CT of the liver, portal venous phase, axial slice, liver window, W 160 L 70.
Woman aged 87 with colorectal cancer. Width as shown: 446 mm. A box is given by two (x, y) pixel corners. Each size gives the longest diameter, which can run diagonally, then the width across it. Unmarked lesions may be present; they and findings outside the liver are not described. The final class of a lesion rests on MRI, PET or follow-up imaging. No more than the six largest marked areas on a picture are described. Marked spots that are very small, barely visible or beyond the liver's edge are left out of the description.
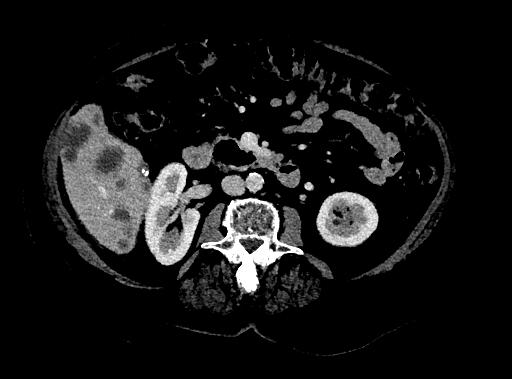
Liver: This slice shows at least six marked liver lesions. (1) 40 by 20 mm hypoattenuating lesion in the right hepatic lobe, within (63, 120)-(90, 162). (2) 31 by 26 mm hypoattenuating mass in the right hepatic lobe, within (95, 147)-(123, 177). (3) Heterogeneous lesion, 28 by 16 mm, mostly 30 to 60 HU, in the right liver lobe, within (113, 207)-(132, 236). (4) 10 by 8 mm hypoattenuating focal lesion in the right lobe, within (119, 241)-(129, 249). (5) Hypoattenuating focal lesion, 9 mm, in the right lobe, within (117, 179)-(125, 188). (6) 8 by 6 mm hypoattenuating lesion in the right hepatic lobe, within (94, 116)-(100, 125). Lesion 1 measures about 30 HU relative to about 75 HU in the background liver.
IMPRESSION: Multiple liver lesions in the right lobe, up to 40 mm here.
Outcome: All of them were malignant.